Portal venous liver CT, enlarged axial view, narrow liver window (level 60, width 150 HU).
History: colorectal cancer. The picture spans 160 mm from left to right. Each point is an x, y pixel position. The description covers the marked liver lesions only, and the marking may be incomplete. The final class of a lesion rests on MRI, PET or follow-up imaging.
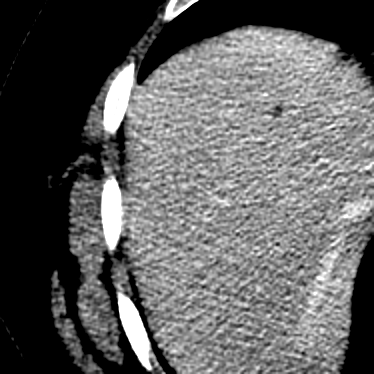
- Findings: A hypoattenuating lesion is seen in the liver; it measures about 7 mm on this slice.
- Appearance: It is under 1 cm, too small to characterize on CT.
- Position: (277, 110).
- Impression: Hypoattenuating lesion in the liver, up to 7 mm here.
- Outcome: MRI, PET or follow-up imaging showed it to be benign.